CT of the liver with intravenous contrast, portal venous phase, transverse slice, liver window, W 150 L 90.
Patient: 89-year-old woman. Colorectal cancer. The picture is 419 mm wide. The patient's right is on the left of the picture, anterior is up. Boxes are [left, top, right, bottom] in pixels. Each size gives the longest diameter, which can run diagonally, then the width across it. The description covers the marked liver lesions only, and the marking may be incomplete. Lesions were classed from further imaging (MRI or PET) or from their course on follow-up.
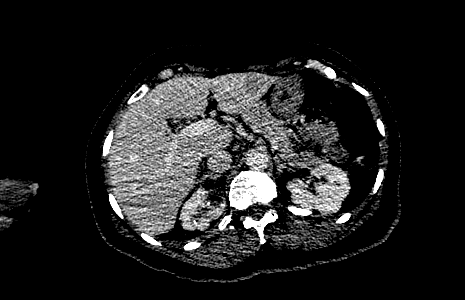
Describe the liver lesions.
This slice shows a mildly hypoattenuating lesion of about 29 by 23 mm in the left lobe.
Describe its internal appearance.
It has about 10 HU lower attenuation than the background liver (85 versus 95 HU).
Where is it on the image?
Its bounding box is [243, 72, 270, 97].
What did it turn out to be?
Malignant lesion.